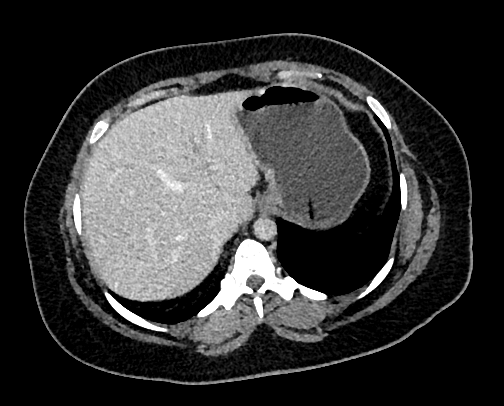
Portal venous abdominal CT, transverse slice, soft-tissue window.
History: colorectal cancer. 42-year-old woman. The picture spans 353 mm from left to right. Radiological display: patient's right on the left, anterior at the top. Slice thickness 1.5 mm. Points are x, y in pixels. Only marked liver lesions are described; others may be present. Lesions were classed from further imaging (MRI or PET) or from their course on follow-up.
{"findings": "No focal lesion was marked in the liver shown. The liver measures about 125 HU."}